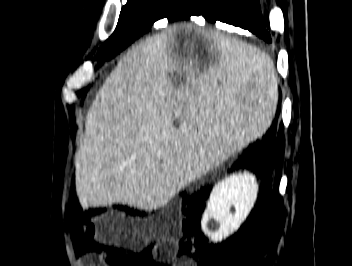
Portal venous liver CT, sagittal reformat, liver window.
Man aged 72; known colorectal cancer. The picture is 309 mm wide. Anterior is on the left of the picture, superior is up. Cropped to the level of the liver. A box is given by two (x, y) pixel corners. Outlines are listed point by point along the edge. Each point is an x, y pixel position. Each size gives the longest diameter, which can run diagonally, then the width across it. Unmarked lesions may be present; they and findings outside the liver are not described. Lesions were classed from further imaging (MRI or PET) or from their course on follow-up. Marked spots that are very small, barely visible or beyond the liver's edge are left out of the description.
One marked liver lesion is cut in three separate parts on this plane. (1) 5.2 x 4.4 cm heterogeneous mass lesion in the right liver lobe, with the plane passing through its right margin, within (165, 25)-(220, 76). (2) Lobulated or irregular heterogeneous mass lesion, 4.1 x 2.8 cm, mostly 35 to 65 HU, in the right hepatic lobe, with the plane passing through its right margin, outline (174, 70) (187, 70) (186, 73) (190, 77) (190, 81) (184, 86) (209, 87) (195, 88) (195, 90) (200, 91) (199, 95) (183, 94) (182, 97) (167, 97) (167, 93) (173, 92) (171, 90) (173, 87) (164, 78) (167, 73). (3) 1.1 x 0.6 cm mildly hypoattenuating lesion in the right lobe, posteriorly, with the plane passing through its right margin, outline (253, 80) (256, 80) (252, 82) (253, 84) (256, 84) (256, 85) (245, 85) (249, 85) (250, 82) (252, 82). Part 1 measures mostly 20 to 50 HU, relative to about 75 HU in the background liver. The lesion was classed as malignant.